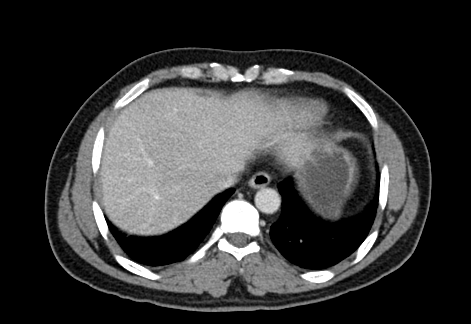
Liver CT with intravenous contrast, portal venous phase, axial image, soft-tissue window.
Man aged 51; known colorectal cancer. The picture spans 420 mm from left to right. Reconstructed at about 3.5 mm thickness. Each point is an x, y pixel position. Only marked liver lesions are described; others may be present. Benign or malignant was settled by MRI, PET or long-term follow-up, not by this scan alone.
Findings: No liver lesion is outlined on this slice.